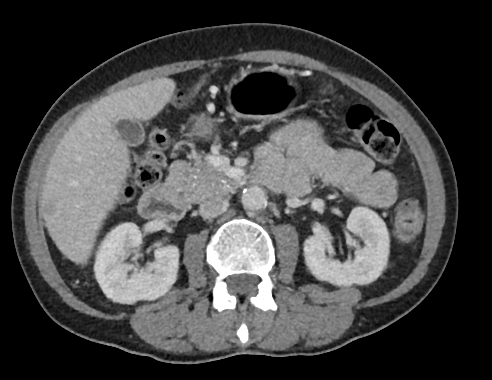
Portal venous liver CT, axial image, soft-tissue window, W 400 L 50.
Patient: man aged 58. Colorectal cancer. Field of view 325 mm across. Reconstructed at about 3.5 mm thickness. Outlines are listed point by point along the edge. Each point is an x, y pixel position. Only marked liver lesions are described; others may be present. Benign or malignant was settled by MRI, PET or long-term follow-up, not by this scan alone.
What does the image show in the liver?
An ovoid hypoattenuating lesion is seen in the right lobe; it measures about 14 x 10 mm on this slice.
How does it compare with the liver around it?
It has about 25 HU lower attenuation than the background liver (80 versus 105 HU).
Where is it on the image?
Its edge follows 48,195 51,197 57,196 56,214 48,215 43,211 43,205 46,203.
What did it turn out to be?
Malignant lesion.